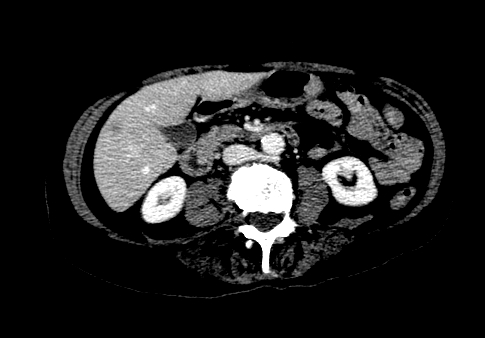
CT of the upper abdomen, portal venous phase, transverse slice, narrow liver window (level 80, width 160 HU).
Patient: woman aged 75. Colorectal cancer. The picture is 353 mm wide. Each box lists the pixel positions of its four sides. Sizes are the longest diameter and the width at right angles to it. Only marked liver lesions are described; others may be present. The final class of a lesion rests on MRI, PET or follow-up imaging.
Findings: Hypoattenuating lesion in the right hepatic lobe, in its inferior part, about 8 mm. It lies within left=111, top=123, right=121, bottom=132.
Impression: Hypoattenuating lesion in the right hepatic lobe, up to 8 mm here.
Outcome: Malignant lesion.